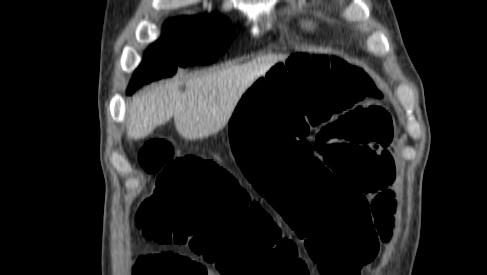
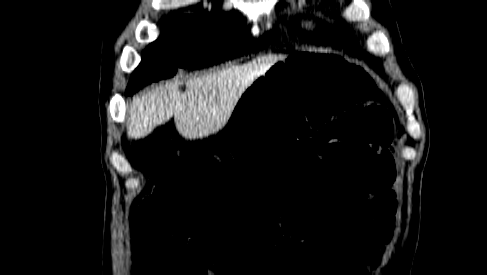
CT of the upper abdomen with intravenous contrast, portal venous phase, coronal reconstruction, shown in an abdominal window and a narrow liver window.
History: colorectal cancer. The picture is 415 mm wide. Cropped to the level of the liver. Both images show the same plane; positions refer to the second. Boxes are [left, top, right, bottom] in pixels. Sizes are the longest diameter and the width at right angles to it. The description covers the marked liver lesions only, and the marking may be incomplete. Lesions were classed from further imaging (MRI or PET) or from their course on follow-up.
There is a hypoattenuating focal lesion in the liver, measuring about 0.8 cm. Position: [179, 85, 187, 93]. It proved benign.